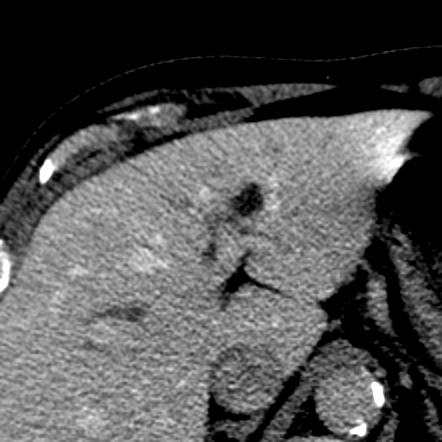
CT of the upper abdomen, portal venous phase, zoomed axial slice through the mid liver, liver window.
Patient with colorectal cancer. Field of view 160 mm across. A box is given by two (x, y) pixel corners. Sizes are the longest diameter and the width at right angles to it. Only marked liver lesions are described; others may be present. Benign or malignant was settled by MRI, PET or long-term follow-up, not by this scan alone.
A round hypoattenuating focal lesion is seen in the left liver lobe; it measures about 15 x 12 mm on this slice. It has about 90 HU lower attenuation than the background liver (20 versus 110 HU). Its margin is well defined. Location on the image: (226, 186)-(265, 221). It proved to be benign.